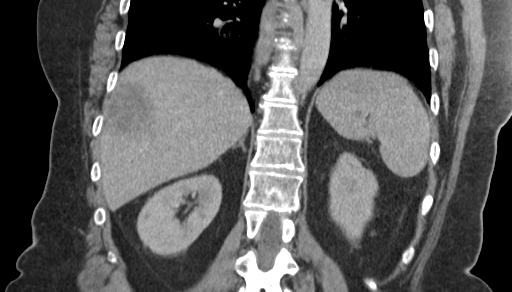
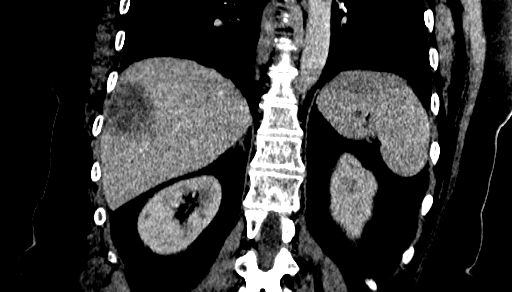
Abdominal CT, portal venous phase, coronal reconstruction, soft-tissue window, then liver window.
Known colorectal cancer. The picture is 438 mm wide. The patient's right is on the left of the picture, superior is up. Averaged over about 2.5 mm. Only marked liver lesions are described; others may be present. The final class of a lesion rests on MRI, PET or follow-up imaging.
- Findings: There is a round hypoattenuating mass lesion in the right liver lobe, measuring about 49 by 45 mm.
- Appearance: Its attenuation is about 50 HU; the background liver is about 85 HU.
- Impression: Round hypoattenuating mass lesion in the right liver lobe, 49 mm on this plane.
- Outcome: MRI, PET or follow-up imaging showed it to be benign.